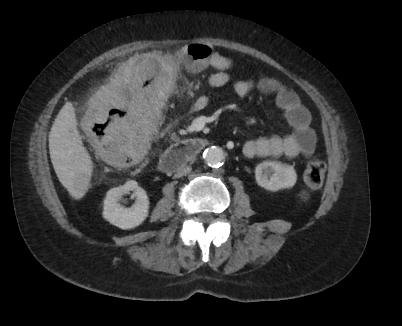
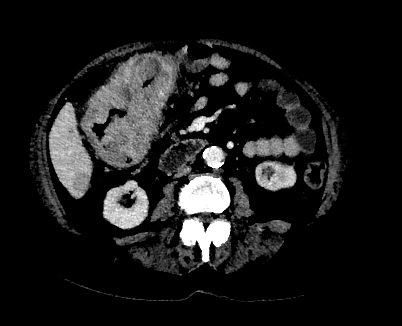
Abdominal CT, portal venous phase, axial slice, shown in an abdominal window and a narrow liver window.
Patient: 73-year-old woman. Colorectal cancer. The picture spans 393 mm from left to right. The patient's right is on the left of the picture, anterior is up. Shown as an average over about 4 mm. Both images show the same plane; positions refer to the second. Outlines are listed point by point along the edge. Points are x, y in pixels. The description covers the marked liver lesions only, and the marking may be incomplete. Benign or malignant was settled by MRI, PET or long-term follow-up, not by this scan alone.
Two marked liver lesions are seen on this slice. (1) 20 by 16 mm mildly hypoattenuating focal lesion in the right hepatic lobe, subcapsular, outline 79,172 83,172 88,175 88,182 84,191 76,191 72,184 73,178 75,177 75,174 77,174. (2) Hypoattenuating lesion, 6 mm, in the right hepatic lobe, outline 70,128 73,128 74,132 71,133 69,131. Lesion 2 is too small to characterize on this CT alone. Lesion 1 has about 15 HU lower attenuation than the background liver (70 versus 85 HU). Both were classed as benign on MRI, PET or follow-up.